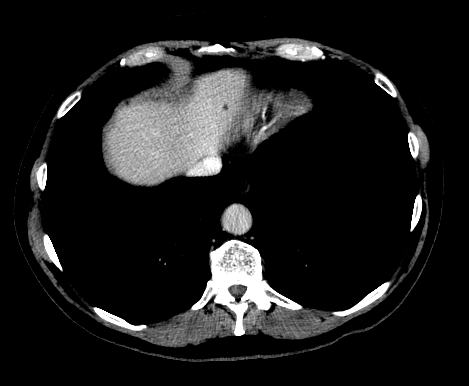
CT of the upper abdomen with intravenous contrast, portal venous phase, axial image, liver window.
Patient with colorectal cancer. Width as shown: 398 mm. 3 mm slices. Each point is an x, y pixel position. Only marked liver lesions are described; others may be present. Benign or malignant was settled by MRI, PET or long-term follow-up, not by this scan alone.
{"findings": "There is a hypoattenuating lesion in the left hepatic lobe, measuring about 8 by 6 mm.", "appearance": "It is too small to characterize.", "position": "It lies at (225, 106).", "impression": "Hypoattenuating lesion of 8 mm in the left hepatic lobe.", "outcome": "It was classed as benign on MRI, PET or follow-up."}